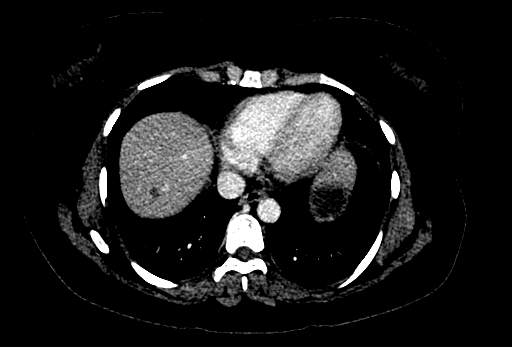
CT abdomen with intravenous contrast, portal venous phase, series of 6 axial images, cranial to caudal, narrow liver window (level 100, width 200 HU).
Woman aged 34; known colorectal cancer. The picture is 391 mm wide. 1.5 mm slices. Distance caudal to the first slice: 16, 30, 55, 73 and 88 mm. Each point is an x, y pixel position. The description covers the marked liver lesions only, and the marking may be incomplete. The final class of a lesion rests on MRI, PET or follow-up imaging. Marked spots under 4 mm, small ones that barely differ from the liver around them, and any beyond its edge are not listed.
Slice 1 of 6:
Hypoattenuating focal lesion in the right liver lobe, near the hepatic dome, about 9 mm. Location on the image: (155, 193).
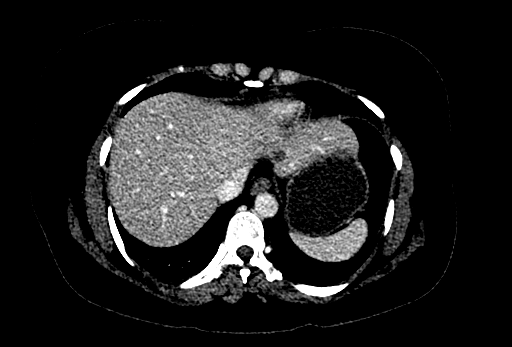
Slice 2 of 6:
This slice shows a hypoattenuating focal lesion of about 9 mm in the liver. It is too small to characterize. It lies at (279, 156).
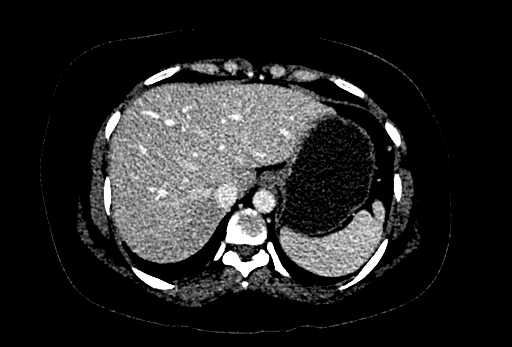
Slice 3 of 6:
No liver lesion is outlined on this slice. Liver attenuation is about 115 HU.
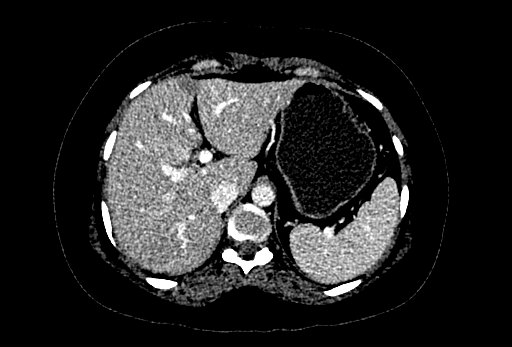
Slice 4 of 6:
A hypoattenuating lesion is seen in the liver; it measures about 16 by 12 mm on this slice. It has about 35 HU lower attenuation than the background liver (80 versus 115 HU).
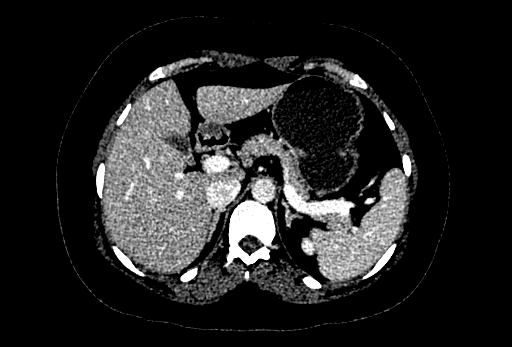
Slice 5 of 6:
No focal liver lesion is marked on this slice. The liver measures about 115 HU.
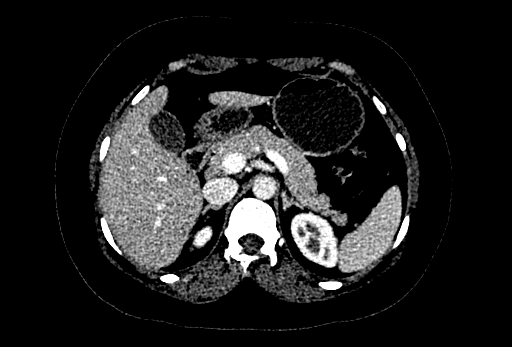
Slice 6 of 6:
No focal liver lesion is marked on this slice. The liver measures about 115 HU.
Summary: Three marked liver lesions are seen on these slices. Over all its slices, the largest spans 20 mm transverse, 15 mm anteroposterior and 10 mm craniocaudal, volume about 0.74 mL.
Outcome: All of them proved benign.